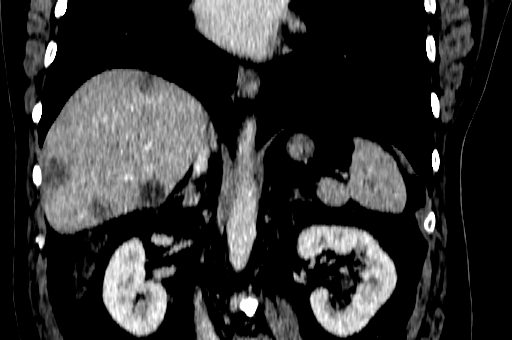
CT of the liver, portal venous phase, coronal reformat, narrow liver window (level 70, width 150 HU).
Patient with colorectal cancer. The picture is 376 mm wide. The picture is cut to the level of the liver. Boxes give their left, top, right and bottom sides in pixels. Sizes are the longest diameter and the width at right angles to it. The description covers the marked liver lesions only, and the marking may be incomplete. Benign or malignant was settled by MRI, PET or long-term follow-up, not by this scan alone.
Four focal liver lesions are marked on this plane. (1) 2.9 x 2.3 cm hypoattenuating lesion in the right hepatic lobe, within left=47, top=158, right=73, bottom=192. (2) 2.2 x 1.9 cm hypoattenuating lesion in the right hepatic lobe, within left=138, top=177, right=165, bottom=203. (3) Hypoattenuating focal lesion, 1.8 x 1.5 cm, in the right hepatic lobe, within left=87, top=199, right=111, bottom=217. (4) Round hypoattenuating focal lesion, 1.4 x 1.2 cm, in the right lobe, subcapsular, within left=138, top=76, right=154, bottom=92. Lesion 1 has about 30 HU lower attenuation than the background liver (50 versus 80 HU). All of them proved to be malignant.